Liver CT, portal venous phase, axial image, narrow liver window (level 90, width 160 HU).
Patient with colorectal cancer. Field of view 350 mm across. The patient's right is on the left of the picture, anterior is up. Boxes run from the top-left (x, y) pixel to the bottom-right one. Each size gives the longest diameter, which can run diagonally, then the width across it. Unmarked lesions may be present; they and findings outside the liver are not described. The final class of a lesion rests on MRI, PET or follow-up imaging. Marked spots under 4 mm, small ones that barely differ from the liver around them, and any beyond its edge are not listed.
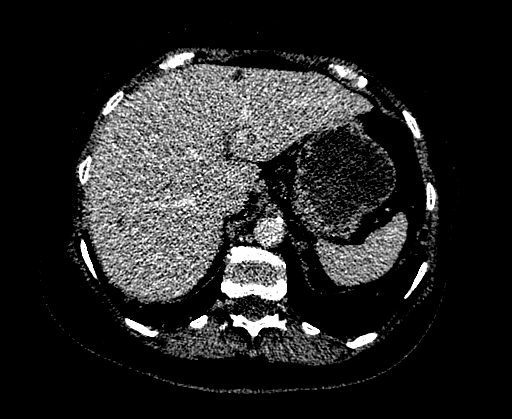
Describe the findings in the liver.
This slice shows a hypoattenuating focal lesion of about 9 x 7 mm in the left lobe, subcapsular.
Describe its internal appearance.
It is too small to characterize on this CT alone.
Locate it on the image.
Its bounding box is (232, 68) to (242, 81).
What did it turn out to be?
It was classed as benign on MRI, PET or follow-up.